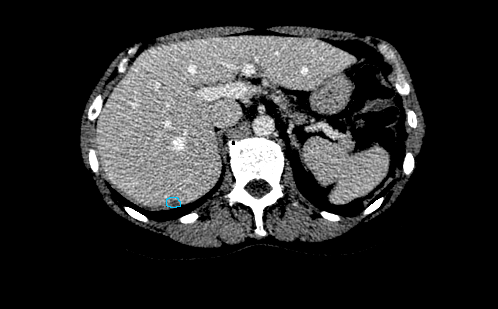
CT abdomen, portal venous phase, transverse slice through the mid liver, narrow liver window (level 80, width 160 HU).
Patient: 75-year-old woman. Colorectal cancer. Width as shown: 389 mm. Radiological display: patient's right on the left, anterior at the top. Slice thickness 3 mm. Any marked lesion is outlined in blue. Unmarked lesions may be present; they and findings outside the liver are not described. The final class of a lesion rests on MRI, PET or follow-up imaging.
This slice shows a hypoattenuating lesion of about 8 by 5 mm in the right lobe, posteriorly, subcapsular. It is too small to characterize on this CT alone. It was classed as benign on MRI, PET or follow-up.